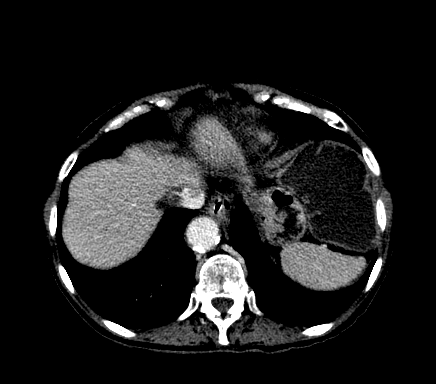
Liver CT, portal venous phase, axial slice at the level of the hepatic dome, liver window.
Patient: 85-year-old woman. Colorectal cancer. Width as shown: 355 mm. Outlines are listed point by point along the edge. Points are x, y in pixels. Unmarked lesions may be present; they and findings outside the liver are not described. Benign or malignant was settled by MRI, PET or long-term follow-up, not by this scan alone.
{"findings": "Markedly hypoattenuating focal lesion in the liver, near the hepatic dome, subcapsular, about 1.2 x 0.9 cm.", "appearance": "It has about 75 HU lower attenuation than the background liver (10 versus 85 HU).", "position": "Its outline runs through (160, 199) (164, 199) (169, 206) (164, 210) (161, 210) (155, 206) (156, 201).", "impression": "Markedly hypoattenuating focal lesion in the liver, 1.2 cm on this slice.", "outcome": "It was classed as benign on MRI, PET or follow-up."}